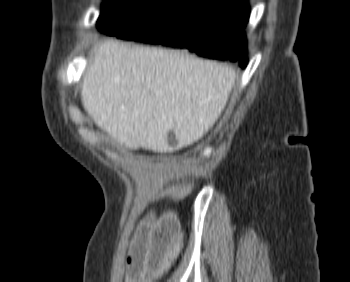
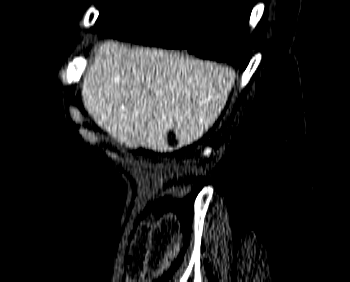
Portal venous liver CT, sagittal reformatted image, soft-tissue window, then liver window.
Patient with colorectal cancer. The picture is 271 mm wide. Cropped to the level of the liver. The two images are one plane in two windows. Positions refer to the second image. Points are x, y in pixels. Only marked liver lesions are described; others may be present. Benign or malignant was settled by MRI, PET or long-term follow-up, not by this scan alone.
Liver: This plane shows a markedly hypoattenuating focal lesion of about 13 by 9 mm in the right hepatic lobe, inferiorly. Its attenuation is about 20 HU; the background liver is about 120 HU. Its margin is well defined. Location on the image: (171, 137).
Conclusion: Markedly hypoattenuating focal lesion of 13 mm in the right hepatic lobe.
Outcome: MRI, PET or follow-up imaging showed it to be benign.